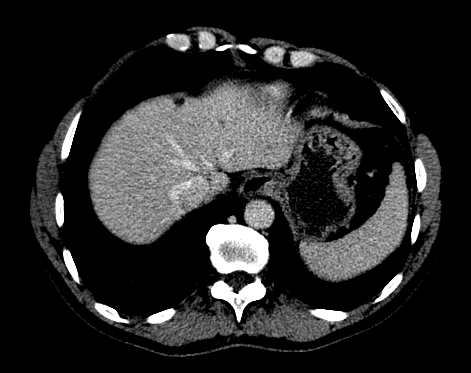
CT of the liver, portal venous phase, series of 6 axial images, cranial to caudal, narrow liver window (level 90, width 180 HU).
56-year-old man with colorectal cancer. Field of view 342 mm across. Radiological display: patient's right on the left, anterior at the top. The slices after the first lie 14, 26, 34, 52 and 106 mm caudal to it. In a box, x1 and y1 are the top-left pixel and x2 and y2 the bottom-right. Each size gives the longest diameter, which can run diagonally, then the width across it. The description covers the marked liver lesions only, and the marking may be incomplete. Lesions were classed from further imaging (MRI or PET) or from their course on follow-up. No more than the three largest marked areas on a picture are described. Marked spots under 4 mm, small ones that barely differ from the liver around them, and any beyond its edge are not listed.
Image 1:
This slice shows at least two marked liver lesions. (1) 9 mm hypoattenuating lesion in the liver, within x1=174 y1=98 x2=185 y2=107. (2) 6 mm hypoattenuating focal lesion in the liver, within x1=181 y1=203 x2=188 y2=210. They are under 1 cm, too small to characterize on CT.
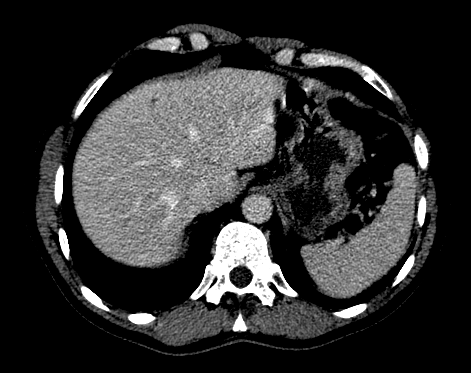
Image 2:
A hypoattenuating lesion is seen in the liver; it measures about 6 by 4 mm on this slice. It is too small to characterize on this CT alone. Position: x1=151 y1=97 x2=159 y2=102.
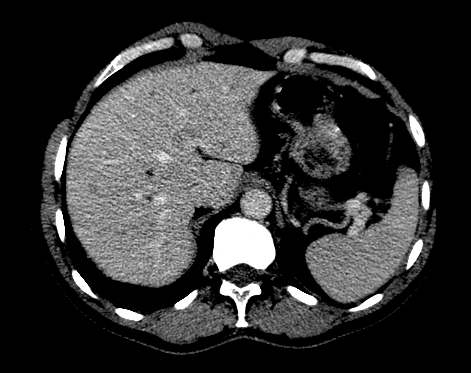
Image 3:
This slice shows at least two marked liver lesions. (1) Hypoattenuating focal lesion, 6 mm, in the right hepatic lobe, within x1=146 y1=169 x2=154 y2=176. (2) Hypoattenuating lesion, 6 mm, in the liver, within x1=190 y1=88 x2=196 y2=94. They are too small to characterize.
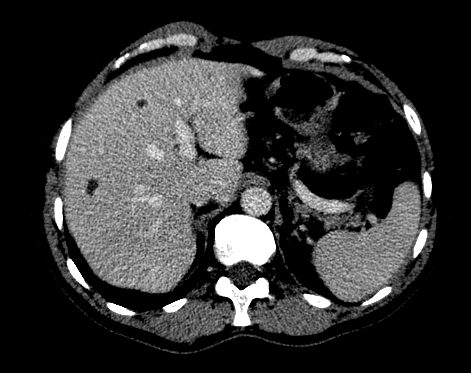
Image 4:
Two marked liver lesions are seen on this slice. (1) 13 by 8 mm ovoid markedly hypoattenuating lesion in the right hepatic lobe, within x1=86 y1=179 x2=98 y2=195. (2) 8 by 6 mm hypoattenuating lesion in the liver, within x1=137 y1=99 x2=147 y2=107. Lesion 2 is too small to characterize on this CT alone. Lesion 1 measures about 20 HU relative to about 95 HU in the background liver. Its margin is well defined.
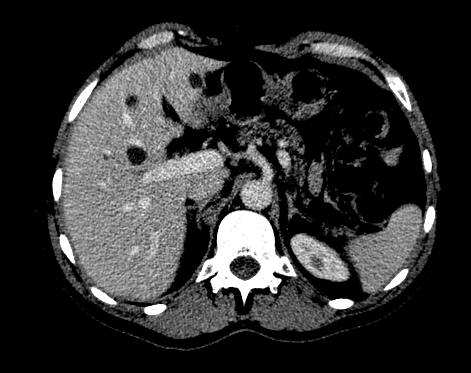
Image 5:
Four marked liver lesions are seen on this slice. (1) Round markedly hypoattenuating lesion, 15 by 13 mm, in the right lobe, within x1=127 y1=146 x2=146 y2=164. (2) Hypoattenuating focal lesion, 8 mm, in the right lobe, anteriorly, within x1=127 y1=96 x2=137 y2=106. (3) Hypoattenuating lesion, 8 mm, in the liver, within x1=191 y1=76 x2=199 y2=85. Lesion 3 is too small to characterize on this CT alone. Lesion 1's attenuation is about 5 HU; the background liver is about 95 HU. Its margin is well defined.
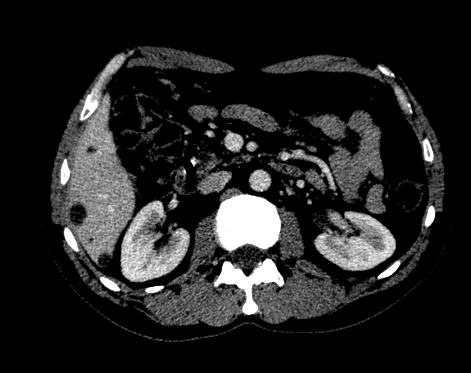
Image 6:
Four marked liver lesions are seen on this slice. (1) Markedly hypoattenuating lesion, 16 by 13 mm, in the right liver lobe, inferiorly, within x1=69 y1=204 x2=86 y2=225. (2) Hypoattenuating lesion, 9 mm, in the right lobe, in its inferior part, posteriorly, subcapsular, within x1=99 y1=253 x2=110 y2=263. (3) Hypoattenuating lesion, 7 by 5 mm, in the right hepatic lobe, inferiorly, within x1=88 y1=147 x2=96 y2=153. Lesion 3 is too small to characterize. Lesion 1 has about 90 HU lower attenuation than the background liver (5 versus 95 HU). Its margin is well defined.
Conclusion: Disseminated liver lesions, more than 15. The largest by volume has a longest axial diameter of 15 mm over all slices and a craniocaudal extent of 16 mm; its volume is about 1.8 mL.
Outcome: All of them were benign.